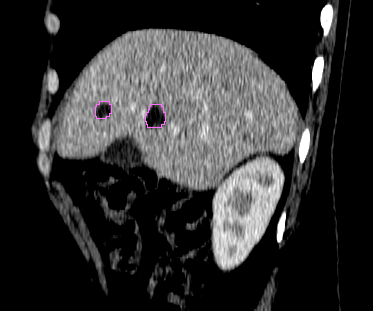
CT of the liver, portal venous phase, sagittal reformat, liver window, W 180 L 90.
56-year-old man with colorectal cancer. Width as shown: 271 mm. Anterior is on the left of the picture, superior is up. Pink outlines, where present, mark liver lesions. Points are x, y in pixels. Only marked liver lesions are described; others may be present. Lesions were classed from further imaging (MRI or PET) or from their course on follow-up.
FINDINGS: Two marked liver lesions are seen on this plane. (1) 18 by 14 mm markedly hypoattenuating focal lesion in the right lobe, at (155, 117). (2) Markedly hypoattenuating focal lesion, 14 by 11 mm, about 15 HU, in the right liver lobe, anteriorly, at (102, 110). Lesion 1 measures about 5 HU relative to about 100 HU in the background liver.
IMPRESSION: Two liver lesions in the right lobe, the larger 18 mm on this plane.
Outcome: Both were benign.